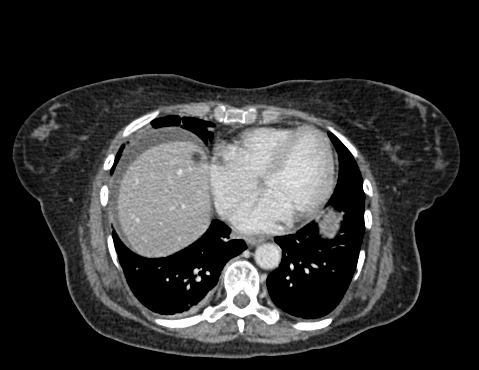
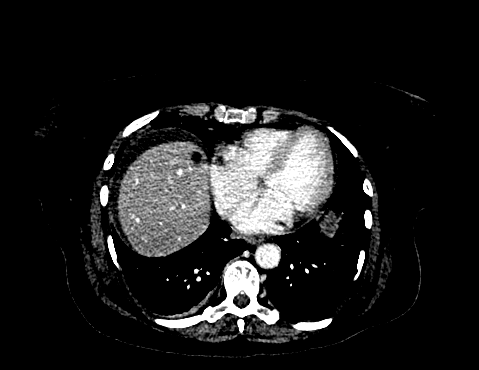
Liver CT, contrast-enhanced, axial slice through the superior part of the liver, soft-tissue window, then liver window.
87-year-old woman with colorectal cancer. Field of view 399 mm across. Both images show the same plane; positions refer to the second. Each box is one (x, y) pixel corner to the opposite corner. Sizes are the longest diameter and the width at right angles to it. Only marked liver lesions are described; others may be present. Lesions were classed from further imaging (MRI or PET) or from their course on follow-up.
Description: A hypoattenuating focal lesion is seen in the liver; it measures about 14 x 11 mm on this slice. It measures about -5 HU relative to about 100 HU in the background liver. It is well defined. Its bounding box is (189, 148) to (201, 164).
Conclusion: Hypoattenuating focal lesion in the liver, 14 mm on this slice.
Outcome: MRI, PET or follow-up imaging showed it to be benign.